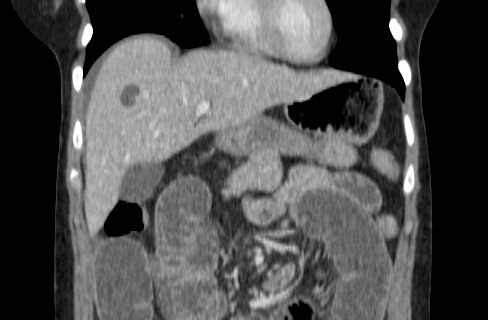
CT of the liver with intravenous contrast, portal venous phase, coronal reconstruction, soft-tissue window, W 400 L 50.
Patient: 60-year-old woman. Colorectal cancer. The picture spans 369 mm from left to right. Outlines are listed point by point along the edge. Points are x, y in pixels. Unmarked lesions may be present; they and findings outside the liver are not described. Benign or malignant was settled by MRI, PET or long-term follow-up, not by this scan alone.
There is an ovoid hypoattenuating focal lesion in the right liver lobe, measuring about 20 x 14 mm. It has about 90 HU lower attenuation than the background liver (20 versus 110 HU). It is well circumscribed. Its edge follows (129, 82) (136, 82) (136, 84) (140, 87) (139, 94) (136, 95) (136, 100) (132, 103) (132, 105) (123, 105) (120, 100) (121, 90) (122, 87) (128, 85). It was classed as benign.